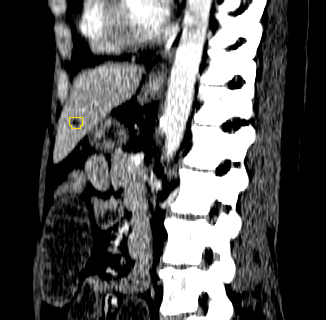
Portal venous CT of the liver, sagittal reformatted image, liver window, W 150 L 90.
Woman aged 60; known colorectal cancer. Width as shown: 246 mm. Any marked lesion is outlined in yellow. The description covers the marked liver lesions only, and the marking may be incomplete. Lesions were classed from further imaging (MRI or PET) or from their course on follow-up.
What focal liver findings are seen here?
There is a hypoattenuating lesion in the left lobe, measuring about 0.8 cm.
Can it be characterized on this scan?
It is under 1 cm, too small to characterize on CT.
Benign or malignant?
MRI, PET or follow-up imaging showed it to be benign.